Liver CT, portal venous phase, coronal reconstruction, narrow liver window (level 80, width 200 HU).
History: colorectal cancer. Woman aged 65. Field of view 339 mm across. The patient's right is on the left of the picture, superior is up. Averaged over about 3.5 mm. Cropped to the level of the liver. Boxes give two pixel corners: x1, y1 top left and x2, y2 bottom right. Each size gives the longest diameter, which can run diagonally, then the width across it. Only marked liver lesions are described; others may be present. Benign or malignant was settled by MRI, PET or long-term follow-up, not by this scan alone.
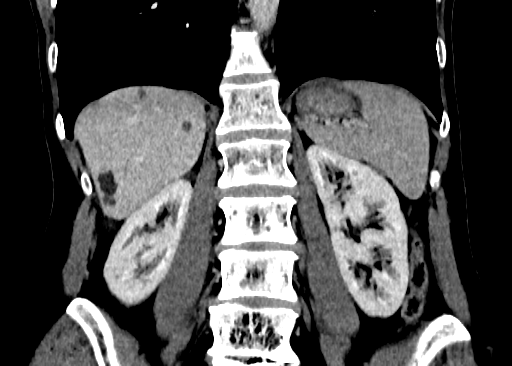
Description: Four focal liver lesions are marked on this plane. (1) Markedly hypoattenuating lesion, 2.5 x 1.2 cm, in the right hepatic lobe, within x1=99 y1=169 x2=115 y2=206. (2) Hypoattenuating lesion, 0.8 cm, in the right hepatic lobe, subcapsular, with the plane passing through its posterior margin, within x1=138 y1=87 x2=147 y2=95. (3) 0.6 cm hypoattenuating lesion in the liver, with the plane passing through its anterior margin, within x1=183 y1=121 x2=191 y2=128. (4) Hypoattenuating lesion, 0.6 x 0.3 cm, in the right hepatic lobe, inferiorly, subcapsular, with the plane passing through its posterior margin, within x1=107 y1=221 x2=112 y2=229. Lesion 1 measures about 10 HU relative to about 110 HU in the background liver. Its margin is well defined.
Conclusion: Multiple liver lesions, up to 2.5 cm here. All are hypoattenuating to the liver.
Outcome: All of them were classed as benign on MRI, PET or follow-up.